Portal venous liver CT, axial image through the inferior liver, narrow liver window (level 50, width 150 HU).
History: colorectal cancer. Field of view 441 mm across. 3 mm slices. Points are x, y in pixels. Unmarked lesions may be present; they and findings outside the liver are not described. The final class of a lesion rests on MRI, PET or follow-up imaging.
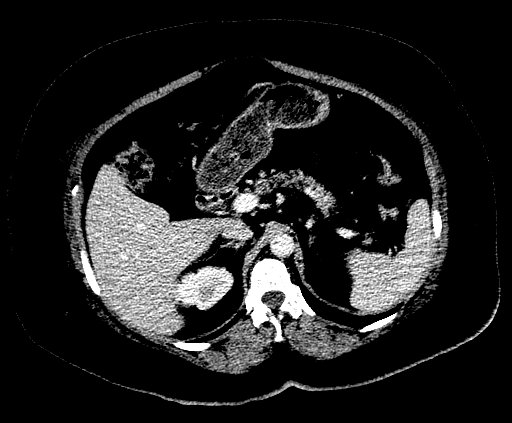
Findings: No liver lesion was outlined on this slice. The liver measures about 80 HU.